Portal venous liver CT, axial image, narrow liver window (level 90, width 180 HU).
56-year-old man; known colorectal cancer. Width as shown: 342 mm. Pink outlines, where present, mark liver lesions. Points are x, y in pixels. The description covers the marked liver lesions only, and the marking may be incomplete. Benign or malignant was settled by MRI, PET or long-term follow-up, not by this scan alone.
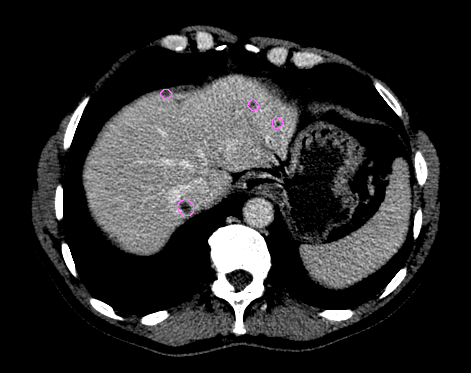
{"findings": "Four focal liver lesions are marked on this slice. (1) Hypoattenuating focal lesion, 9 mm, in the liver, at (185, 207). (2) 5 mm hypoattenuating focal lesion in the left liver lobe, at (277, 123). (3) 5 mm hypoattenuating focal lesion in the left hepatic lobe, at (253, 105). (4) 4 mm hypoattenuating lesion in the liver, at (166, 94).", "appearance": "They are too small to characterize.", "impression": "Four liver lesions, the largest 9 mm on this slice. All are hypoattenuating to the liver.", "outcome": "MRI, PET or follow-up imaging showed all of them to be benign."}